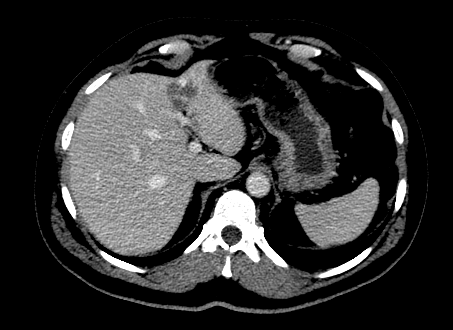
Abdominal CT, portal venous phase, axial, coronal and sagittal views through a lesion, narrow liver window (level 80, width 200 HU).
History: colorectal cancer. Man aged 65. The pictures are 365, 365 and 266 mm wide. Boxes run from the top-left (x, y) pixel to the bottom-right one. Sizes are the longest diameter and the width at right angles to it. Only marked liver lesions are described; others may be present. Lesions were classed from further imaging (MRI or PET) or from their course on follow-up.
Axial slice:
There is a round heterogeneous lesion in the liver, measuring about 2.6 x 2.6 cm. It measures mostly 50 to 85 HU, relative to about 100 HU in the background liver. Its bounding box is (167, 78) to (198, 109).
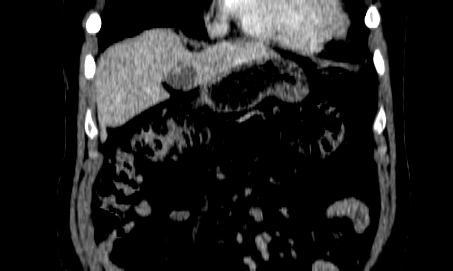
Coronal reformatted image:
2.7 x 2.2 cm. It lies within (166, 62) to (198, 88).
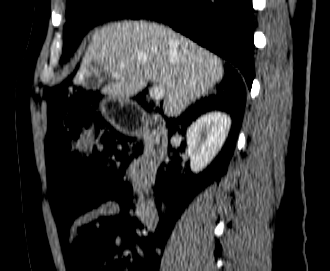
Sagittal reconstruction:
2.5 x 2.2 cm. Location on the image: (80, 62) to (109, 88).
Conclusion: Across all its slices, the lesion extends 3.0 cm transverse, 2.7 cm anteroposterior and 2.2 cm craniocaudal, with a volume of about 5.8 mL.
Final class: Benign.